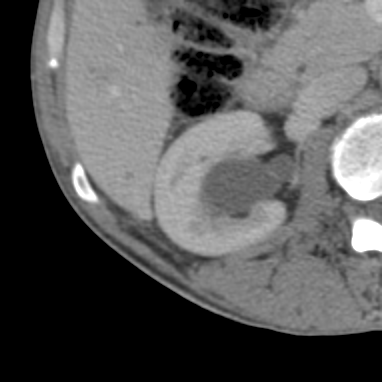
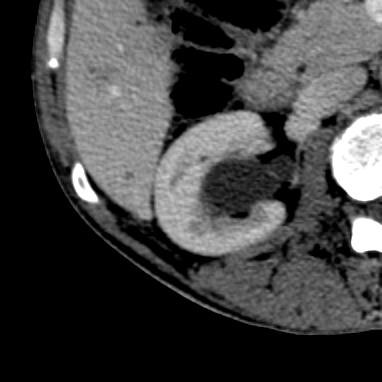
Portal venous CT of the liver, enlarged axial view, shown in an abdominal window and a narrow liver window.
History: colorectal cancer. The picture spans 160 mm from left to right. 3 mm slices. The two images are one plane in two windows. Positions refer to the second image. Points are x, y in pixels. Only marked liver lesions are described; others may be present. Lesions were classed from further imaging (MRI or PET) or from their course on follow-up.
Two focal liver lesions are marked on this slice. (1) Mildly hypoattenuating focal lesion, 0.6 cm, in the right liver lobe, at (126, 174). (2) Hypoattenuating lesion, 0.4 x 0.2 cm, in the right lobe, with the slice passing through its inferior margin, at (164, 41). Lesion 1 is too small to characterize on this CT alone. Lesion 2 was malignant; lesion 1 was benign.